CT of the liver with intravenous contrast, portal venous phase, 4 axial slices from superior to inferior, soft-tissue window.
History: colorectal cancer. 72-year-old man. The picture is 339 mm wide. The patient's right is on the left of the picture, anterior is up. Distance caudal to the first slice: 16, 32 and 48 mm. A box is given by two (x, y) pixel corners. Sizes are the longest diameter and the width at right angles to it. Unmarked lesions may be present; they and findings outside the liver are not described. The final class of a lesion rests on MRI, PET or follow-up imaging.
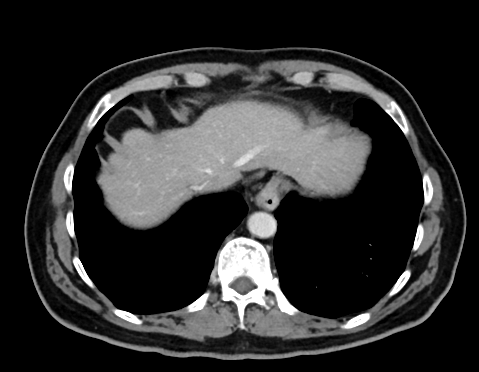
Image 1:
No liver lesion is outlined on this slice. The liver measures about 100 HU.
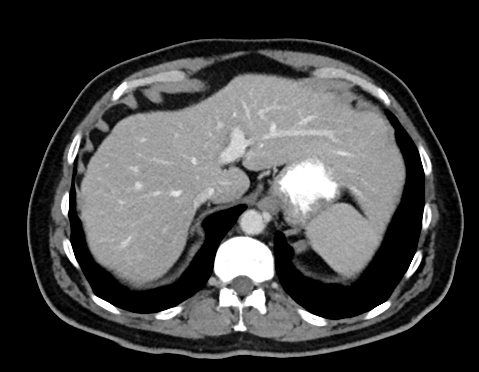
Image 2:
No focal liver lesion is marked on this slice. Liver attenuation is about 95 HU.
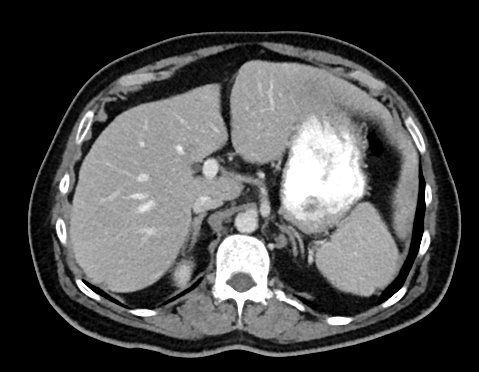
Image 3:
No focal lesion was marked in the liver shown. Liver attenuation is about 95 HU.
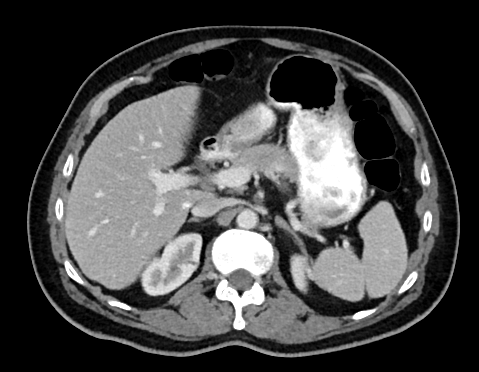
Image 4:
No liver lesion is outlined on this slice. Liver attenuation is about 95 HU.
Summary: No liver lesion was marked on any slice.